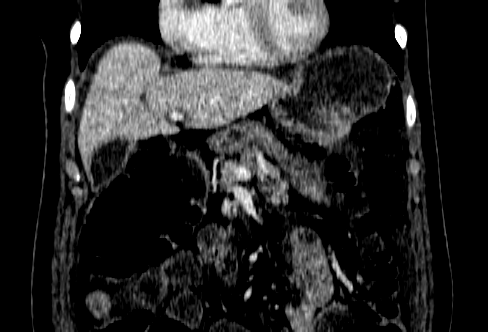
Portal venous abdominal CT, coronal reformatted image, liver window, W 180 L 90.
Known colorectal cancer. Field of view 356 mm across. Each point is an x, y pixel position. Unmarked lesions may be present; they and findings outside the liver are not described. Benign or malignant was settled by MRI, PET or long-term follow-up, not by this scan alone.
Hypoattenuating lesion in the liver, about 8 x 6 mm. It is under 1 cm, too small to characterize on CT. Location on the image: (142, 96). It was classed as benign on MRI, PET or follow-up.